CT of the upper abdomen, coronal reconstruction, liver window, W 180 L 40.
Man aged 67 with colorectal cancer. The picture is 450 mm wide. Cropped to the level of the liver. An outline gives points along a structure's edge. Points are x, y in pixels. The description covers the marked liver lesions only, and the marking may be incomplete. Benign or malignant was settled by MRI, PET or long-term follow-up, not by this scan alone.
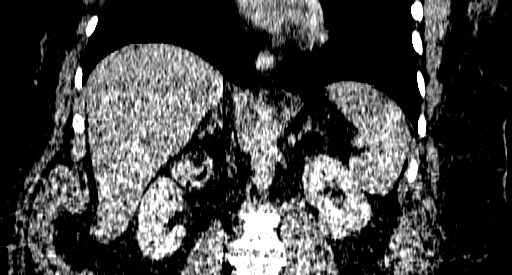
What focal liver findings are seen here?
No liver lesion was outlined on this plane.